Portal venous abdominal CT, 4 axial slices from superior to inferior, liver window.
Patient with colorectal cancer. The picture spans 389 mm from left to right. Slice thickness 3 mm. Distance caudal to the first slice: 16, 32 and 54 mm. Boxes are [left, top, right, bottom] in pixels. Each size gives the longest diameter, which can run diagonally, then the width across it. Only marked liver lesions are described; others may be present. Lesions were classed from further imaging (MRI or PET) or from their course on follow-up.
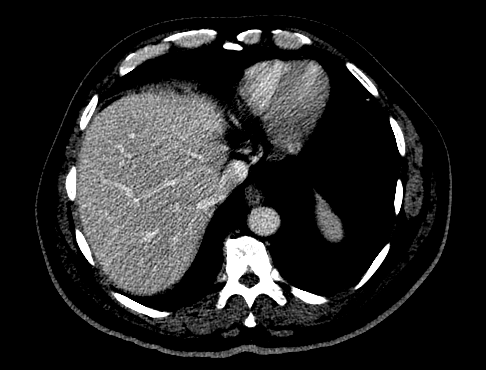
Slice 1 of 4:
No focal liver lesion is marked on this slice. The liver measures about 105 HU.
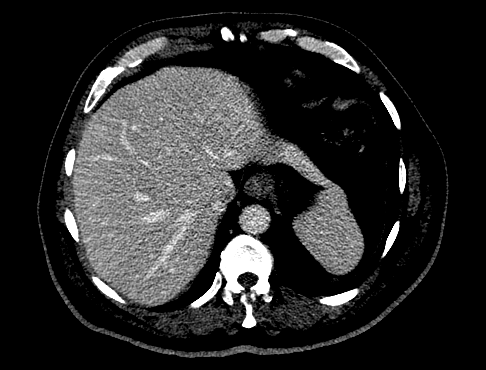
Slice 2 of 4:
No focal liver lesion is marked on this slice. The liver measures about 105 HU.
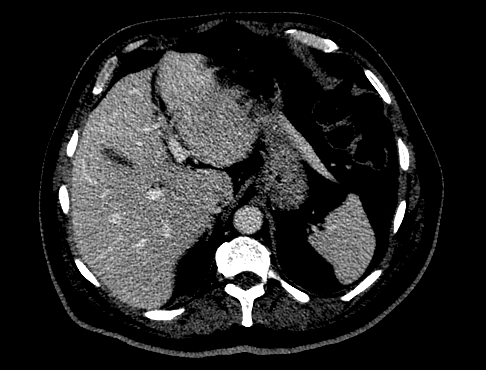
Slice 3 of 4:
No liver lesion is outlined on this slice. The liver measures about 100 HU.
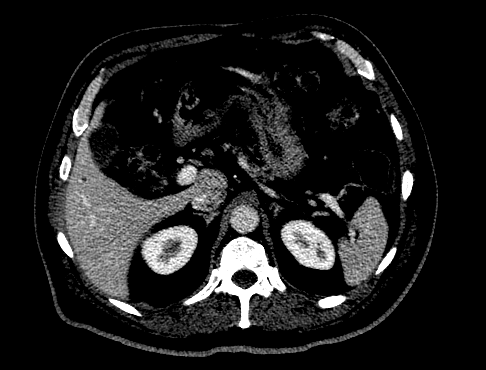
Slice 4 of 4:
This slice shows a hypoattenuating lesion of about 0.6 x 0.4 cm in the right liver lobe. It is too small to characterize. Position: [80, 177, 86, 182].
Summary: One liver lesion is marked in the scan in the right lobe.
Outcome: It was classed as benign on MRI, PET or follow-up.